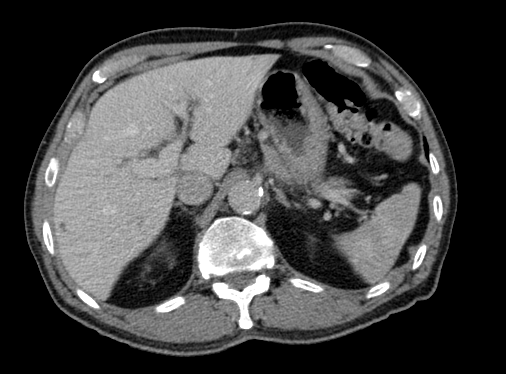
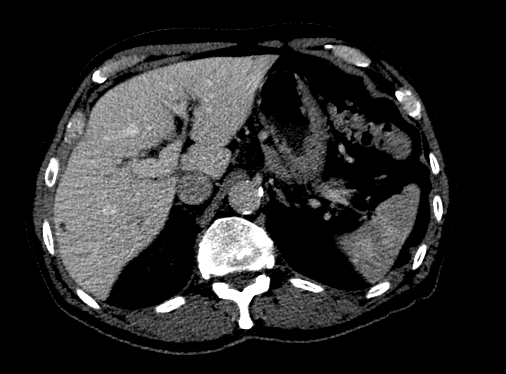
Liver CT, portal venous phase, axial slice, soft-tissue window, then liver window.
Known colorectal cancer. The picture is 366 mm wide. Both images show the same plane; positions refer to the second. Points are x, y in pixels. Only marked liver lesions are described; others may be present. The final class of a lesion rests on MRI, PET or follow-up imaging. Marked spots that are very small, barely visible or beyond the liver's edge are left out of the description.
There is a hypoattenuating focal lesion in the right liver lobe, measuring about 8 x 6 mm. It is under 1 cm, too small to characterize on CT. Location on the image: (63, 226). It was classed as benign on MRI, PET or follow-up.